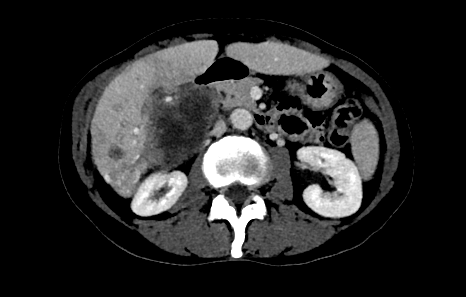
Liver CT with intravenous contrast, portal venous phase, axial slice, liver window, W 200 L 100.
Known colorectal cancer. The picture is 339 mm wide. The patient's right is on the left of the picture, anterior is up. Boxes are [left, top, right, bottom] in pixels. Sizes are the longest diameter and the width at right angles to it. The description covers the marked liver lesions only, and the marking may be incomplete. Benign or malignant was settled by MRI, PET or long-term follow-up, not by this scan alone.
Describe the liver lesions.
This slice shows two marked areas that are joined on neighboring slices. (1) Heterogeneous mass, 73 by 50 mm, in the liver, within [145, 85, 221, 166]. (2) 12 by 8 mm ovoid hypoattenuating lesion in the right hepatic lobe, about 65 HU, within [108, 149, 124, 160].
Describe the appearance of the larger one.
Most of part 1 measures between 25 and 65 HU, relative to about 105 HU in the adjacent liver.
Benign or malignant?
Malignant lesion.